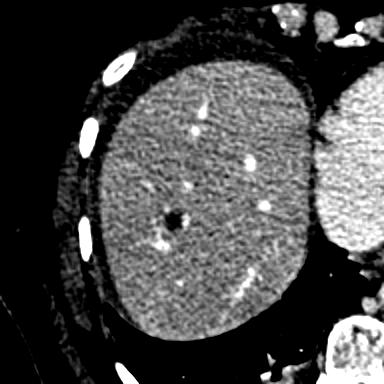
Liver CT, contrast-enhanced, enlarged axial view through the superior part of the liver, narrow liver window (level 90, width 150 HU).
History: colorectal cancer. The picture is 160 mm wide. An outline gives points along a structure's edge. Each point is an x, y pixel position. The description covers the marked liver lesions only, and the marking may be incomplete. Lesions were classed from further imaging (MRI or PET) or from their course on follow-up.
This slice shows a hypoattenuating focal lesion of about 1.2 x 1.0 cm in the right lobe. It has about 70 HU lower attenuation than the background liver (15 versus 85 HU). It is well circumscribed. Its edge follows 170,208 179,208 187,224 173,235 162,231 162,216. It was classed as benign on MRI, PET or follow-up.